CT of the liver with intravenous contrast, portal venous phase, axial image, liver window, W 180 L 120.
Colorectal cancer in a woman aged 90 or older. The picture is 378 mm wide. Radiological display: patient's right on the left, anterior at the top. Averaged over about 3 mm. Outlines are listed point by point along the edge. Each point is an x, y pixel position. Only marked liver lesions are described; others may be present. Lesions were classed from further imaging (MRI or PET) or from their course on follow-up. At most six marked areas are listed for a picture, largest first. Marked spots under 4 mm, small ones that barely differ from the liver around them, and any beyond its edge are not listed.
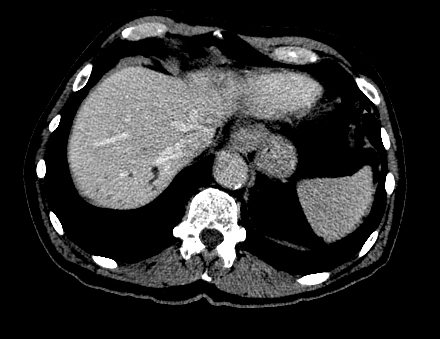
Description: This slice shows at least two marked liver lesions. (1) Irregular hypoattenuating focal lesion, 2.2 x 0.8 cm, in the right hepatic lobe, outline 155,166 158,167 158,176 154,178 151,182 151,184 152,185 153,184 156,189 152,190 151,188 152,185 147,184 147,180 154,175 152,172 152,169. (2) 0.6 x 0.3 cm hypoattenuating focal lesion in the right lobe, outline 130,171 132,172 130,177 128,175. Lesion 2 is under 1 cm, too small to characterize on CT. Lesion 1's attenuation is about 80 HU; the background liver is about 145 HU. It is well circumscribed.
Impression: Multiple liver lesions in the right lobe, up to 2.2 cm here.
Outcome: Both were classed as benign on MRI, PET or follow-up.